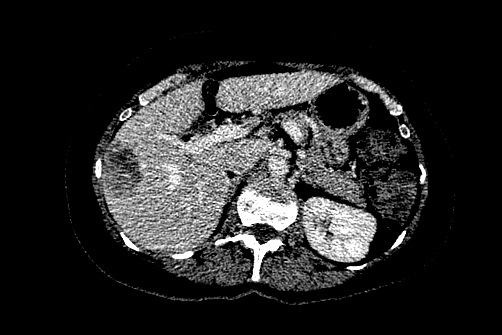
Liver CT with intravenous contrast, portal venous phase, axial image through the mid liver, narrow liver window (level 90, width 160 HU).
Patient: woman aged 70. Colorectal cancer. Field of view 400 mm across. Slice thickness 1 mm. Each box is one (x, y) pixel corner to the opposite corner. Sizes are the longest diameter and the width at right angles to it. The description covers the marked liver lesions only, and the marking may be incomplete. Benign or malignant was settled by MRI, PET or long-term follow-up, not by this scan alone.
Oval heterogeneous lesion in the right hepatic lobe, about 46 by 28 mm. It measures mostly 40 to 80 HU, relative to about 105 HU in the background liver. Location on the image: (108, 139) to (140, 195). It proved malignant.